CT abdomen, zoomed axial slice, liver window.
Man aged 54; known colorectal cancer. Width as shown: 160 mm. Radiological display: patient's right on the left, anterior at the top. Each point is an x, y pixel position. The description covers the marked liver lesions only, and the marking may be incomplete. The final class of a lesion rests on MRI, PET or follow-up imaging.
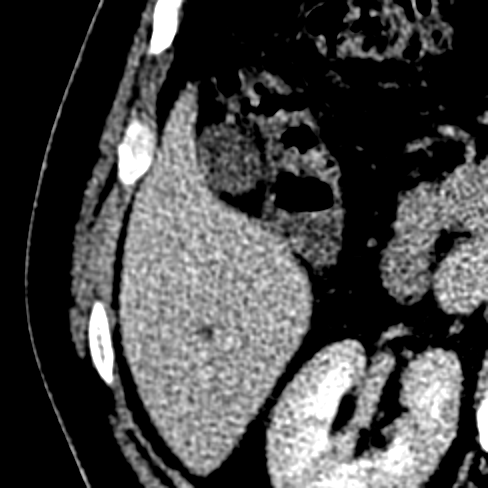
{"findings": "This slice shows a hypoattenuating lesion of about 7 by 5 mm in the right liver lobe.", "appearance": "It is too small to characterize.", "position": "(208, 331).", "impression": "Hypoattenuating lesion of 7 mm in the right liver lobe.", "outcome": "On further imaging or long-term follow-up, it proved malignant."}